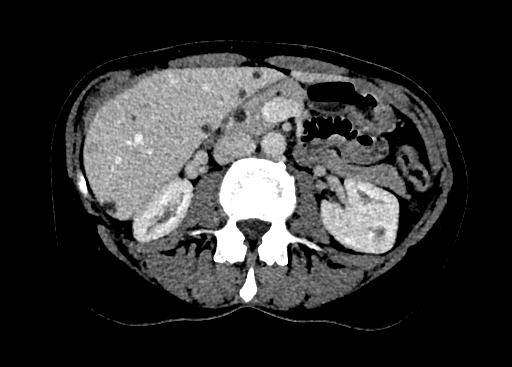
CT abdomen with intravenous contrast, portal venous phase, axial image, narrow liver window (level 80, width 200 HU).
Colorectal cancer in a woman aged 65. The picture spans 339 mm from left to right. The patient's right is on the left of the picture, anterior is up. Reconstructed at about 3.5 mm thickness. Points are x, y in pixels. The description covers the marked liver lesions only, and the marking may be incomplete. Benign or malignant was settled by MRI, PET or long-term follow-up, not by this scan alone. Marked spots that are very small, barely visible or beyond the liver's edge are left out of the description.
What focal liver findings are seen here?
This slice shows at least four marked liver lesions.
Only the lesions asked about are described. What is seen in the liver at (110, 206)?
Hypoattenuating focal lesion in the right liver lobe, posteriorly, subcapsular, about 11 by 7 mm. Its attenuation is about 25 HU; the background liver is about 110 HU. Its margin is well defined. It proved benign.
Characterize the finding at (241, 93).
Hypoattenuating lesion in the liver, about 6 mm. This slice passes through the inferior margin of the lesion. It proved to be benign.
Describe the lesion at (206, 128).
Hypoattenuating focal lesion in the liver, about 6 mm. It is under 1 cm, too small to characterize on CT. On further imaging or long-term follow-up, it proved benign.